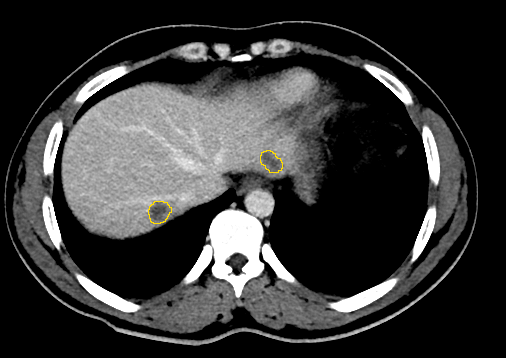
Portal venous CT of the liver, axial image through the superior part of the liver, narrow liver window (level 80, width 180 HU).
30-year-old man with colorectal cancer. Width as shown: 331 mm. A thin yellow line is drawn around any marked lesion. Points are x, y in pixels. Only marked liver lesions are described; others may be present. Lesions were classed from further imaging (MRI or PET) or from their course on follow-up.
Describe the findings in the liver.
Two focal liver lesions are marked on this slice.
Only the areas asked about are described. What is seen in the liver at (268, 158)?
Hypoattenuating lesion in the liver, about 16 x 10 mm. It measures about 60 HU relative to about 100 HU in the background liver. MRI, PET or follow-up imaging showed it to be benign.
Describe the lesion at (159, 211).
Hypoattenuating lesion in the right lobe, about 15 x 13 mm. It measures about 50 HU relative to about 105 HU in the background liver. It proved benign.